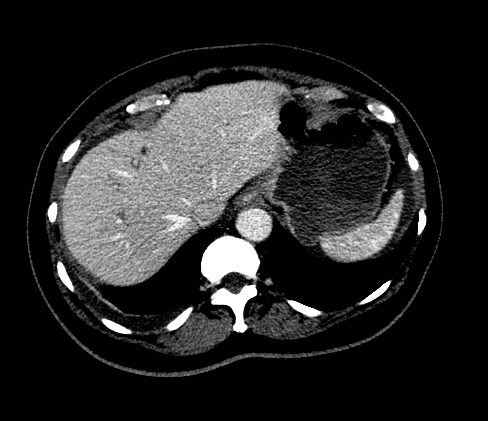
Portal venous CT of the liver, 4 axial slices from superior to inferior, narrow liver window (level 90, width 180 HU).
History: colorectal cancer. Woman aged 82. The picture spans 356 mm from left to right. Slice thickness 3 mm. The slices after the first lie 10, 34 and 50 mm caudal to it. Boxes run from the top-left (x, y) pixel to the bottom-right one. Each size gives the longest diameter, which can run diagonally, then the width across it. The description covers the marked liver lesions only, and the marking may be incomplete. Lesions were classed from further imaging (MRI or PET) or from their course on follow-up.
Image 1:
A hypoattenuating lesion is seen in the liver; it measures about 0.9 x 0.7 cm on this slice. It is under 1 cm, too small to characterize on CT. Its bounding box is (139, 145) to (148, 157).
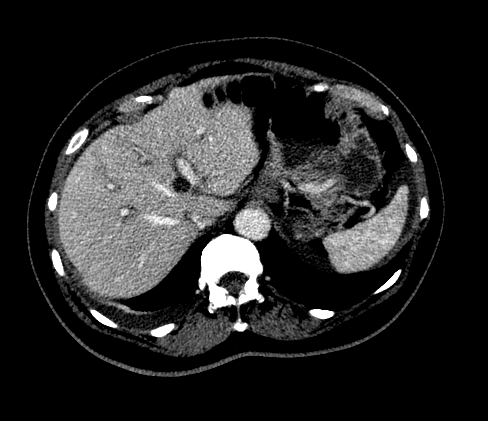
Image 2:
This slice shows a markedly hypoattenuating lesion of about 1.5 x 1.2 cm in the liver. It measures about 10 HU relative to about 100 HU in the background liver. It is well circumscribed. It lies within (171, 176) to (191, 192).
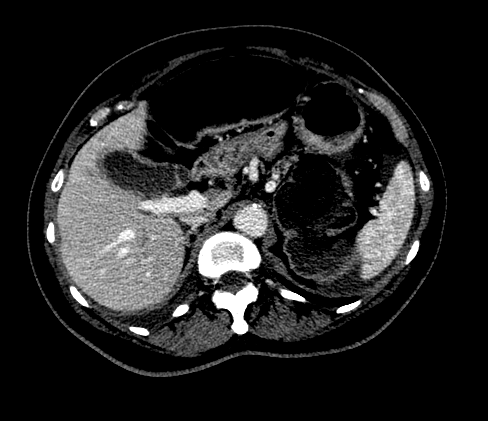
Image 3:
No focal lesion was marked in the liver shown. The liver measures about 110 HU.
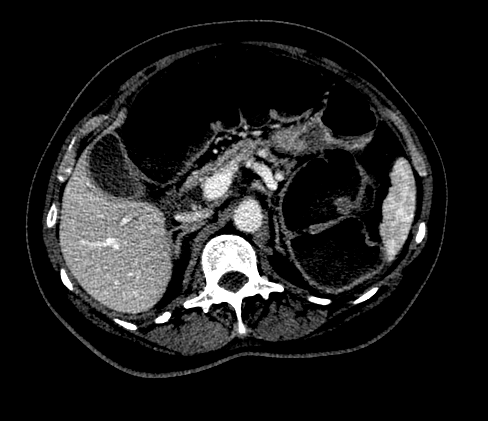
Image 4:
No focal lesion was marked in the liver shown. Liver attenuation is about 110 HU.
Conclusion: The scan shows two marked liver lesions. Across all its slices, the larger extends 1.5 cm transverse, 1.3 cm anteroposterior and 1.2 cm craniocaudal, with a volume of about 1 mL.
Outcome: On further imaging or long-term follow-up, both proved benign.